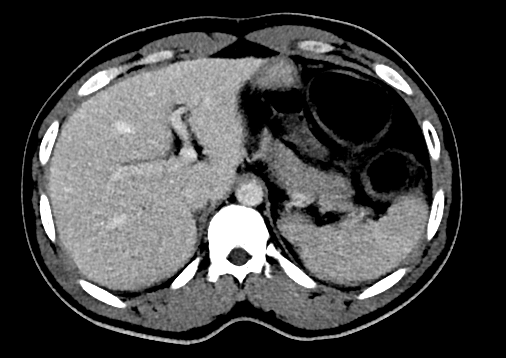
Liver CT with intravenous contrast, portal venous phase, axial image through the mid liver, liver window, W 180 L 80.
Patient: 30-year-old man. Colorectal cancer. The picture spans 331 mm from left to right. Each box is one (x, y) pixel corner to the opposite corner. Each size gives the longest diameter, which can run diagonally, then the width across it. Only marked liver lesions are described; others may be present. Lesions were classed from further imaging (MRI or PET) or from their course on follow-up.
FINDINGS: Hypoattenuating lesion in the right liver lobe, about 3 mm. This is a slice through the superior margin of the lesion. It lies within (143, 206) to (146, 210).
Impression: Hypoattenuating lesion of 3 mm in the right liver lobe.
Outcome: MRI, PET or follow-up imaging showed it to be benign.